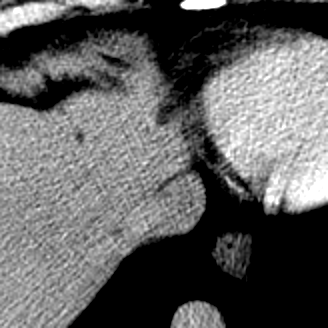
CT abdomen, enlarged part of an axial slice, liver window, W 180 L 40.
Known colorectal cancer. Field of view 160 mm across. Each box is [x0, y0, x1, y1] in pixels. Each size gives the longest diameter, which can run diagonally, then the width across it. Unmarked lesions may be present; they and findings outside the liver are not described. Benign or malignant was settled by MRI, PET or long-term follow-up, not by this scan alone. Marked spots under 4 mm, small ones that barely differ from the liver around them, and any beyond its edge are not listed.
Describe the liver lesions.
At least three marked liver lesions are seen on this slice. (1) Hypoattenuating lesion, 8 mm, in the liver, within [110, 226, 123, 241]. (2) 8 by 6 mm hypoattenuating lesion in the left hepatic lobe, within [156, 108, 167, 123]. (3) 6 mm hypoattenuating focal lesion in the liver, within [74, 130, 85, 143]. Lesion 3 is too small to characterize on this CT alone.
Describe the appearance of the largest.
Lesion 1 is too small to characterize on this CT alone.
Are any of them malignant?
All of them were classed as benign on MRI, PET or follow-up.